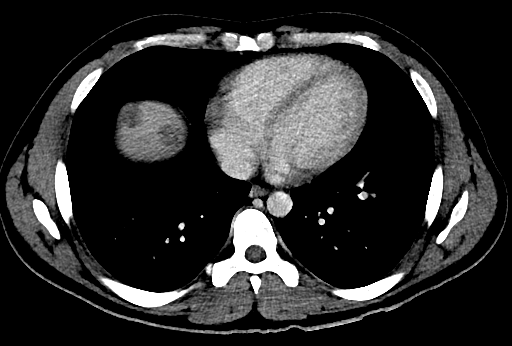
Portal venous abdominal CT, axial slice, liver window, W 200 L 80.
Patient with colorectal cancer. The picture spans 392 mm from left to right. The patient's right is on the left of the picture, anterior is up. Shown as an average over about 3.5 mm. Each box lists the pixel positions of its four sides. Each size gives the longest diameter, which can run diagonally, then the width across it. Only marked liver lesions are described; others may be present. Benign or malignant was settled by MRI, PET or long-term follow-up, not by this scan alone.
- Findings: Two marked liver lesions are seen on this slice. (1) Hypoattenuating focal lesion, 2.0 x 1.7 cm, in the right liver lobe, anteriorly, subcapsular, within left=118, top=103, right=140, bottom=127. (2) Ovoid hypoattenuating lesion, 1.8 x 1.3 cm, in the right hepatic lobe, within left=159, top=126, right=179, bottom=144.
- Appearance: Lesion 1's attenuation is about 45 HU; the adjacent liver is about 85 HU.
- Impression: Two liver lesions in the right lobe, the larger 2.0 cm on this slice.
- Outcome: MRI, PET or follow-up imaging showed both to be malignant.